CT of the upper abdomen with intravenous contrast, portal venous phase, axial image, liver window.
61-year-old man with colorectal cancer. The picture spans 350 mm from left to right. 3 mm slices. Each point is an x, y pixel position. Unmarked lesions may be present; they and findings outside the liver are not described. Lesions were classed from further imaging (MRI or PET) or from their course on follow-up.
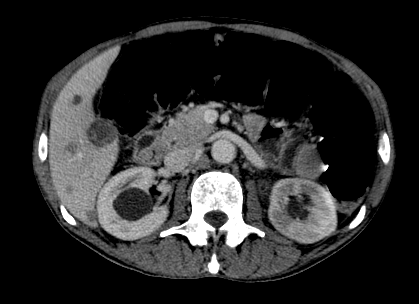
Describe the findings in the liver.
This slice shows four marked liver lesions.
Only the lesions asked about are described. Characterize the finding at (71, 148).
Hypoattenuating focal lesion in the right lobe, about 0.8 cm. It proved malignant.
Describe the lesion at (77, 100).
Hypoattenuating focal lesion in the right lobe, about 0.9 cm. It proved malignant.
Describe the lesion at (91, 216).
Hypoattenuating lesion in the right lobe, about 0.7 cm. This is a slice through the inferior margin of the lesion. It proved to be malignant.